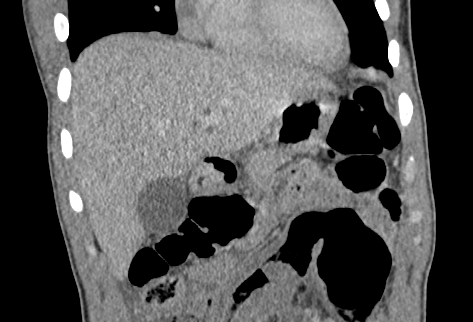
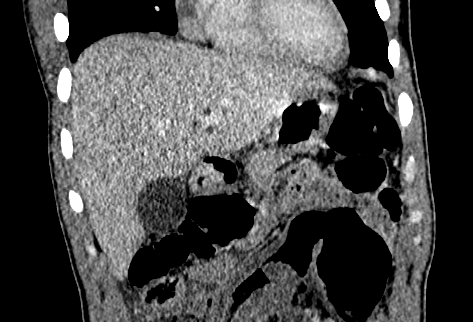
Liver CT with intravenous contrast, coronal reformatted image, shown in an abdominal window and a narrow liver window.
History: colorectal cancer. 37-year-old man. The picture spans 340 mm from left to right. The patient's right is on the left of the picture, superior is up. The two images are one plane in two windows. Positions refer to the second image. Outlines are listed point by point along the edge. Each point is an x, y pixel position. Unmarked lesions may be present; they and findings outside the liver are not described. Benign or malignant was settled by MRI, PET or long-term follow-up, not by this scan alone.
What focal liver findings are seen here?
No focal lesion was marked in the liver shown. Liver attenuation is about 90 HU.